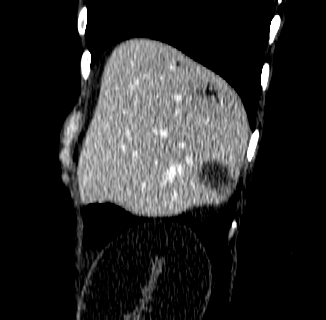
Portal venous liver CT, sagittal reformatted image, liver window, W 150 L 90.
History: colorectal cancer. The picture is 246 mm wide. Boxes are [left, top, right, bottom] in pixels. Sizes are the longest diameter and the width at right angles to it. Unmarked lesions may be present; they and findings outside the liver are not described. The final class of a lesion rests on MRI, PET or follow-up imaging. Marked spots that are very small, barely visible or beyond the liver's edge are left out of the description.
{"findings": "A rounded hypoattenuating lesion is seen in the right liver lobe, posteriorly; it measures about 29 x 25 mm on this plane.", "appearance": "It measures about 45 HU relative to about 100 HU in the background liver.", "position": "[198, 159, 233, 192].", "impression": "Rounded hypoattenuating lesion in the right liver lobe, up to 29 mm here.", "outcome": "Malignant."}